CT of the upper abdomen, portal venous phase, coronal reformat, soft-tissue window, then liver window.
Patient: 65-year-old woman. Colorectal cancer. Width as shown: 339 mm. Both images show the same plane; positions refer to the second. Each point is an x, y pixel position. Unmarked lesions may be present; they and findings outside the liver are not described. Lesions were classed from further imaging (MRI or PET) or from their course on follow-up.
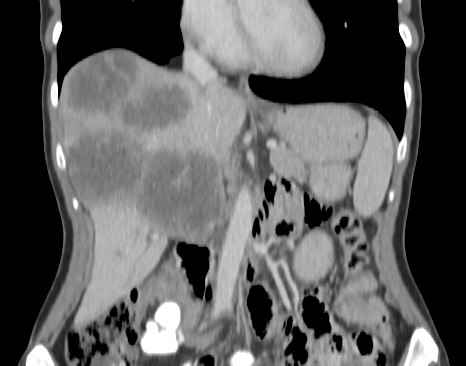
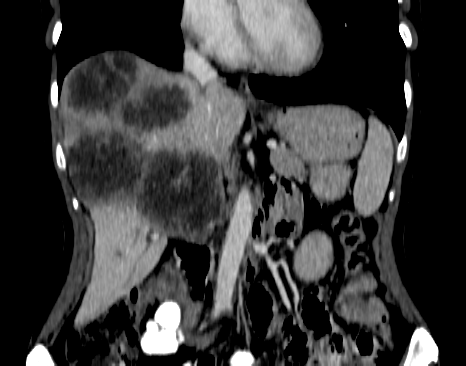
FINDINGS: One marked liver lesion is cut in three separate parts on this plane. (1) Heterogeneous mass lesion, 126 by 82 mm, mostly in the right hepatic lobe, at (176, 190). (2) Oval hypoattenuating mass lesion, 59 by 40 mm, about 35 HU, in the right lobe, extending to the liver capsule, at (107, 77). (3) Hypoattenuating mass, 52 by 35 mm, about 40 HU, mostly in the right hepatic lobe, at (161, 104). Part 1's attenuation varies from about 25 to 55 HU, relative to about 95 HU in the adjacent liver.
Outcome: The lesion was classed as malignant on MRI, PET or follow-up.